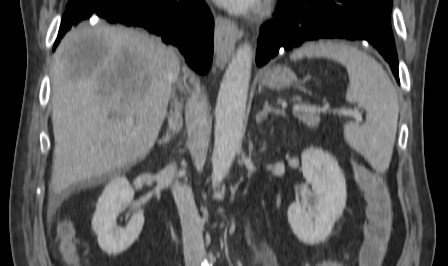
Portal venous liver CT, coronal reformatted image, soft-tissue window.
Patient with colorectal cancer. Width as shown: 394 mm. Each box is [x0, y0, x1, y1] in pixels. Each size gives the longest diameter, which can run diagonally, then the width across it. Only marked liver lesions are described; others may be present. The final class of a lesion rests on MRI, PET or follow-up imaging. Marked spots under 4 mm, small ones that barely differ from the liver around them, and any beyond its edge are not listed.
There is a heterogeneous mass lesion in the right hepatic lobe, measuring about 90 x 65 mm. Most of it measures between 25 and 55 HU, relative to about 70 HU in the background liver. Position: [63, 32, 154, 111]. It proved malignant.